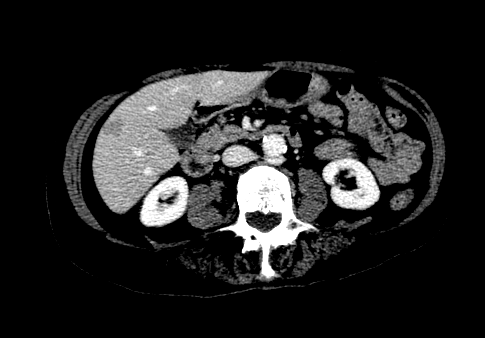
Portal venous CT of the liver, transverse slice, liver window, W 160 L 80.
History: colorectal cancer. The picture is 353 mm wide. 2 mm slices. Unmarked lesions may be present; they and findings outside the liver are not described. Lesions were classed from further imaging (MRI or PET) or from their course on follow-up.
{"findings": "An ovoid mildly hypoattenuating lesion is seen in the right hepatic lobe; it measures about 1.5 x 1.1 cm on this slice.", "appearance": "Its attenuation is about 85 HU; the background liver is about 105 HU.", "impression": "Ovoid mildly hypoattenuating lesion of 1.5 cm in the right hepatic lobe.", "outcome": "It proved malignant."}